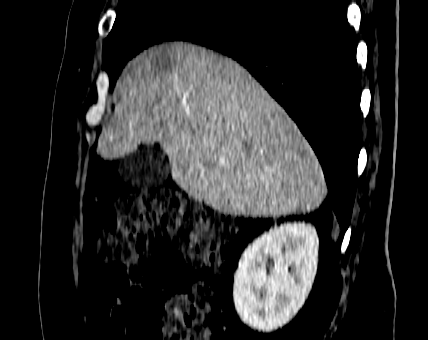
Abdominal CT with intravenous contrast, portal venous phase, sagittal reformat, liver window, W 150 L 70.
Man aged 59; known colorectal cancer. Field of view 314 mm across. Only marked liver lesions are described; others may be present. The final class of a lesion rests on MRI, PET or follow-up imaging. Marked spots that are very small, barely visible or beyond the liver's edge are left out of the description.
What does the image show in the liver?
There is a mildly hypoattenuating lesion in the right hepatic lobe, subcapsular, measuring about 2.5 x 2.4 cm.
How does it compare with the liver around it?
It measures about 50 HU relative to about 70 HU in the adjacent liver.
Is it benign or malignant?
MRI, PET or follow-up imaging showed it to be malignant.